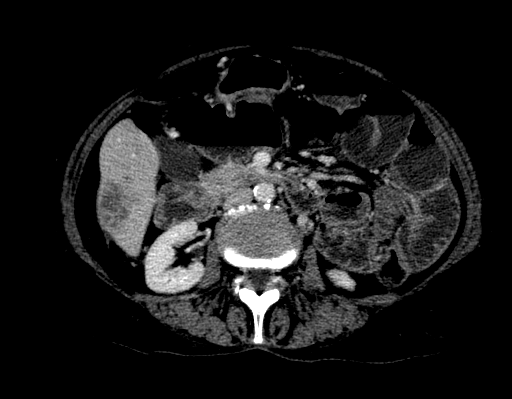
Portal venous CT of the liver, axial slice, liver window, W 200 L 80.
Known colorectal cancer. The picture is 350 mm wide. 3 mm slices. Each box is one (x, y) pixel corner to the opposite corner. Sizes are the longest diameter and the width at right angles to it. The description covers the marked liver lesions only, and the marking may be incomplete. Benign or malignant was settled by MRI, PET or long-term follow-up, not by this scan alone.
Findings: Ovoid heterogeneous lesion in the right liver lobe, about 32 x 23 mm. Most of it measures between 45 and 70 HU, relative to about 95 HU in the background liver. Its bounding box is (99, 184) to (132, 229).
Summary: Ovoid heterogeneous lesion in the right liver lobe, up to 32 mm here.
Outcome: It proved malignant.